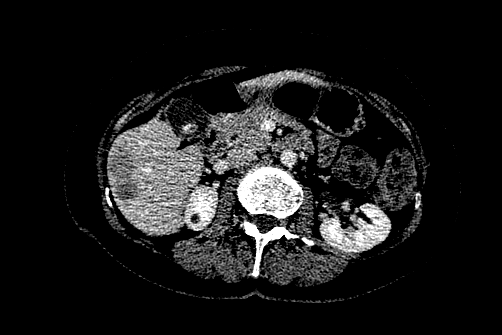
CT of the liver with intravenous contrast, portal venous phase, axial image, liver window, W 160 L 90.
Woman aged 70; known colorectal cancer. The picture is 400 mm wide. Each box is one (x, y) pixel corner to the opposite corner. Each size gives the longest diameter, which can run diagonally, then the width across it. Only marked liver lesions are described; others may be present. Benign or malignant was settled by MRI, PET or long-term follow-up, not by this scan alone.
Findings: A hypoattenuating mass is seen in the right liver lobe; it measures about 45 x 24 mm on this slice. It has about 30 HU lower attenuation than the background liver (75 versus 105 HU). Its bounding box is (109, 145) to (137, 200).
Impression: Hypoattenuating mass in the right liver lobe, up to 45 mm here.
Result of further work-up: Malignant lesion.